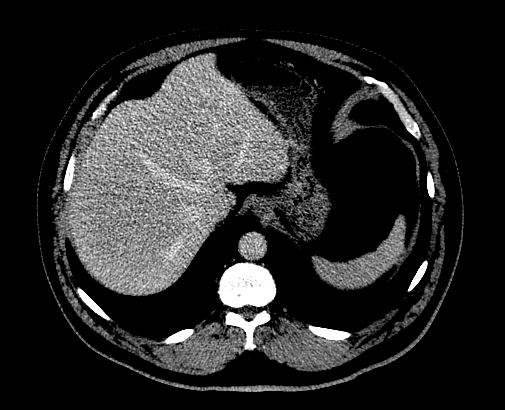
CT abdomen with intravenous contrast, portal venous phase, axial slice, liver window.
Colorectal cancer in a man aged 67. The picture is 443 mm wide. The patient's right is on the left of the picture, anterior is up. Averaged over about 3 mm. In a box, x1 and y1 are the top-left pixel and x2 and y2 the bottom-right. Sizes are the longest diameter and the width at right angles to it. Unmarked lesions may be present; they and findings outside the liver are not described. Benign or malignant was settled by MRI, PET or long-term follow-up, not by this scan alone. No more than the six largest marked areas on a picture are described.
- Findings: No focal liver lesion is marked on this slice.